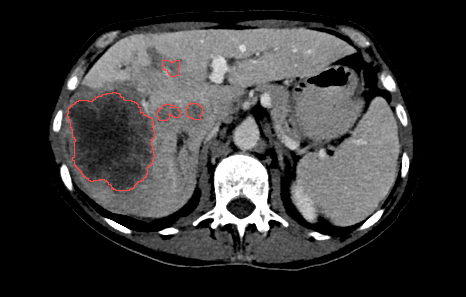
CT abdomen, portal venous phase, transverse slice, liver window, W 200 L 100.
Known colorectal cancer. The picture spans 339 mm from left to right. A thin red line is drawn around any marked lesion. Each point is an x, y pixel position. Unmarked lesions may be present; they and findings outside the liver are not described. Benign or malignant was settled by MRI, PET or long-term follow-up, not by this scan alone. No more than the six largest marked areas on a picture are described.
{"findings": "Four marked areas of partly confluent liver lesions are seen on this slice. (1) 74 by 65 mm heterogeneous lesion in the right liver lobe, at (113, 140). (2) Hypoattenuating lesion, 16 by 10 mm, about 75 HU, in the right liver lobe, at (163, 114). (3) Round hypoattenuating lesion, 11 by 11 mm, about 75 HU, in the liver, at (194, 110). (4) Hypoattenuating lesion, 14 by 10 mm, about 85 HU, in the liver, at (172, 68).", "appearance": "Area 1's attenuation varies from about 25 to 55 HU, relative to about 90 HU in the adjacent liver.", "impression": "Multiple liver lesions, up to 74 mm here.", "outcome": "All of them proved malignant."}